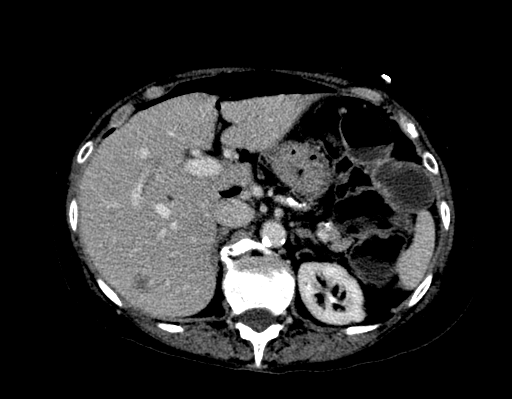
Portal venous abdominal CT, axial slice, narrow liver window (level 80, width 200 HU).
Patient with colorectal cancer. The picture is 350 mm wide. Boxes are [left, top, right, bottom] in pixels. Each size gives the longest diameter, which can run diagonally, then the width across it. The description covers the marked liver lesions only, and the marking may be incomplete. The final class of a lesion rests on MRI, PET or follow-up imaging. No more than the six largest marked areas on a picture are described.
Two marked liver lesions are seen on this slice. (1) 13 x 10 mm hypoattenuating lesion in the right hepatic lobe, within [134, 274, 149, 292]. (2) Hypoattenuating lesion, 6 x 3 mm, in the right hepatic lobe, within [167, 194, 173, 200]. Lesion 2 is under 1 cm, too small to characterize on CT. Lesion 1 measures about 65 HU relative to about 95 HU in the background liver. Malignant: lesion 1. Benign: lesion 2.